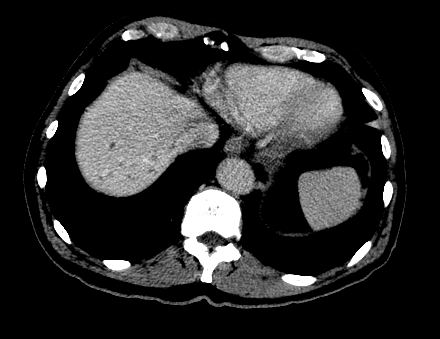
Abdominal CT, portal venous phase, axial image, liver window.
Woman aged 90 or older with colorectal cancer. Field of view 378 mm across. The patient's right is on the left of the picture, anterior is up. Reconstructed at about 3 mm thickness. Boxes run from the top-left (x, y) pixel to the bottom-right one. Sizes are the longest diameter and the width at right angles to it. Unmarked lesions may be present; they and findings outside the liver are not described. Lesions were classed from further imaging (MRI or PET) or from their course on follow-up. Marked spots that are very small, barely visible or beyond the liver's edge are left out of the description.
There is a hypoattenuating lesion in the right lobe, measuring about 0.7 cm. It is under 1 cm, too small to characterize on CT. Position: (109, 142) to (115, 149). On further imaging or long-term follow-up, it proved benign.